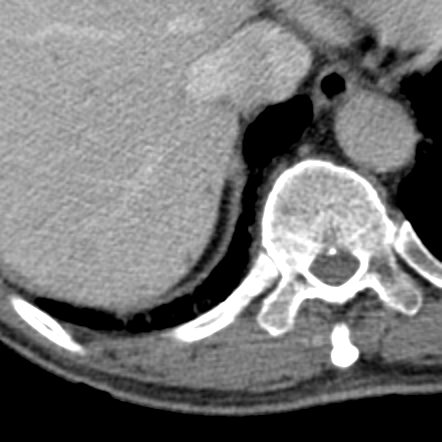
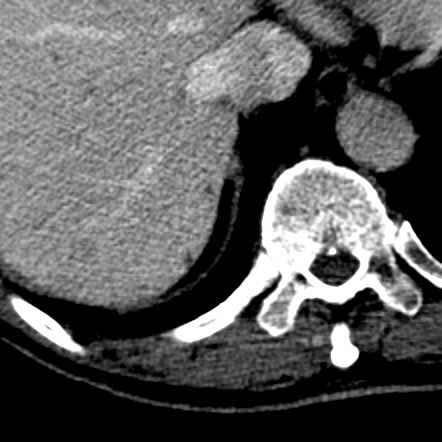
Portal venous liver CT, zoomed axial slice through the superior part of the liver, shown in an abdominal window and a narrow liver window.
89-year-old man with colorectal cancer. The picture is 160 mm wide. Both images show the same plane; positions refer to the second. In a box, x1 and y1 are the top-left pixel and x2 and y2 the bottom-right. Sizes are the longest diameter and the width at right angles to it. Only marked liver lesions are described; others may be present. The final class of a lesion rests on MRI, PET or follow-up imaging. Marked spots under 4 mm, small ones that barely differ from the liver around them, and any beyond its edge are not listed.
Findings: A hypoattenuating focal lesion is seen in the right liver lobe, posteriorly, subcapsular; it measures about 0.6 x 0.3 cm on this slice. It is too small to characterize. Location on the image: x1=184 y1=252 x2=191 y2=267.
Impression: Hypoattenuating focal lesion in the right liver lobe, 0.6 cm on this slice.
Outcome: It was classed as benign on MRI, PET or follow-up.